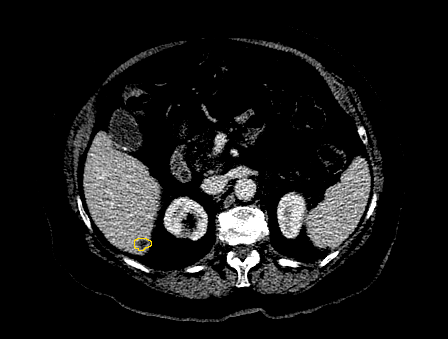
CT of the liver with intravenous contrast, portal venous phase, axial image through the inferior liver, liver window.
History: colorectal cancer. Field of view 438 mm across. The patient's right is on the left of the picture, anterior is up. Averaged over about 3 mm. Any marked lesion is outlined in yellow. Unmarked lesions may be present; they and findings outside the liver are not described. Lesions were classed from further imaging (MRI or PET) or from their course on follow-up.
Oval markedly hypoattenuating lesion in the right lobe, inferiorly, posteriorly, subcapsular, about 1.3 x 0.8 cm. It has about 70 HU lower attenuation than the background liver (15 versus 85 HU). It is well defined. It proved benign.